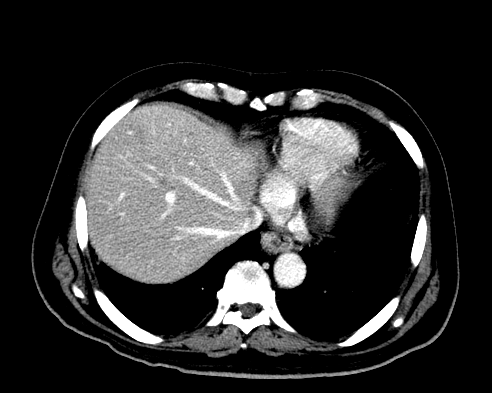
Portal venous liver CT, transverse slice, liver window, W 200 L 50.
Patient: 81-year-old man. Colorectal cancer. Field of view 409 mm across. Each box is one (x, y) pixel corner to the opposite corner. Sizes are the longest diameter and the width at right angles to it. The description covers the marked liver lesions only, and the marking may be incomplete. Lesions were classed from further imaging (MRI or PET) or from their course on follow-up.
Hypoattenuating focal lesion in the right lobe, about 8 mm. Location on the image: (158, 177) to (166, 185). It was classed as malignant on MRI, PET or follow-up.